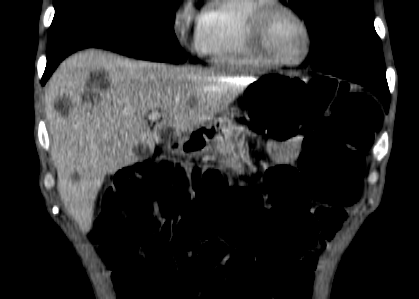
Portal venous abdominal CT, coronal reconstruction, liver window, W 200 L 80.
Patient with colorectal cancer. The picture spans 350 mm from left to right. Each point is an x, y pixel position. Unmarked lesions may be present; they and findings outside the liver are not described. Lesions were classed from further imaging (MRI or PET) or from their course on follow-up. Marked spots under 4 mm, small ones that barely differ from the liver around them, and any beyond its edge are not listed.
{"findings": "At least six marked liver lesions are seen on this plane. (1) Ovoid hypoattenuating lesion, 35 x 23 mm, in the right lobe, at (98, 80). (2) 17 x 15 mm round hypoattenuating focal lesion in the right lobe, at (63, 104). (3) 15 x 14 mm round heterogeneous lesion in the liver, subcapsular, mostly 30 to 55 HU, at (142, 149). (4) Hypoattenuating lesion, 12 x 10 mm, in the liver, at (165, 131). (5) Hypoattenuating lesion, 9 mm, in the left lobe, at (192, 101). (6) 10 x 7 mm hypoattenuating lesion in the right lobe, at (76, 175). Lesion 5 is under 1 cm, too small to characterize on CT.", "appearance": "Lesion 1's attenuation is about 50 HU; the background liver is about 90 HU.", "impression": "Multiple liver lesions in both lobes, up to 35 mm here.", "outcome": "All of them were malignant."}